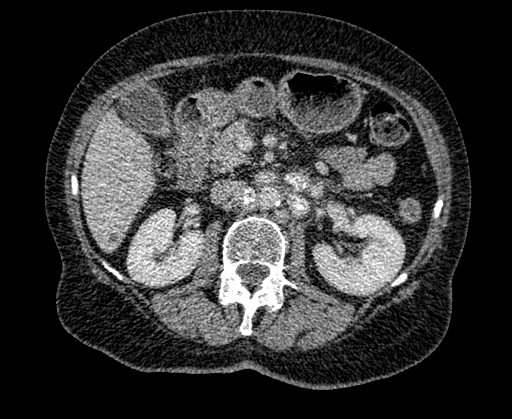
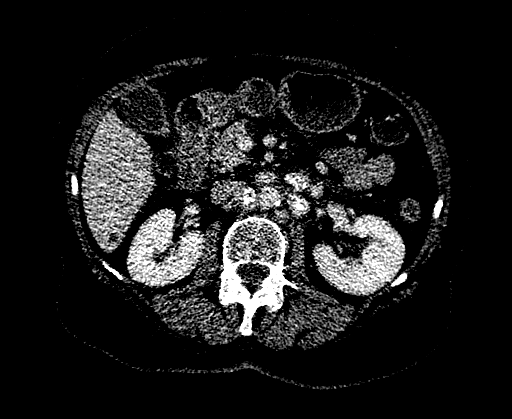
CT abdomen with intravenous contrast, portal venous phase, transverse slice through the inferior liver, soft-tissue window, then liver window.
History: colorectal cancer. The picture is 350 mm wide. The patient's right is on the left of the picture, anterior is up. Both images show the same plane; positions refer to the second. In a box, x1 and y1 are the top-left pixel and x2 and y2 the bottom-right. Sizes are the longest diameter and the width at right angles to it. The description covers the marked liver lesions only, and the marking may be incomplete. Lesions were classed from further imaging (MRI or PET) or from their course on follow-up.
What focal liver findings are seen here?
There is a hypoattenuating lesion in the right liver lobe, inferiorly, posteriorly, measuring about 8 mm.
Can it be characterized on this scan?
It is too small to characterize on this CT alone.
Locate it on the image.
Its bounding box is x1=109 y1=231 x2=118 y2=242.
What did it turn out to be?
It was classed as benign on MRI, PET or follow-up.